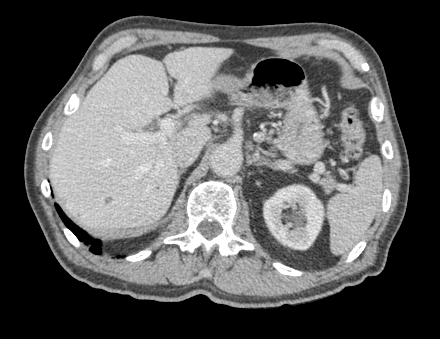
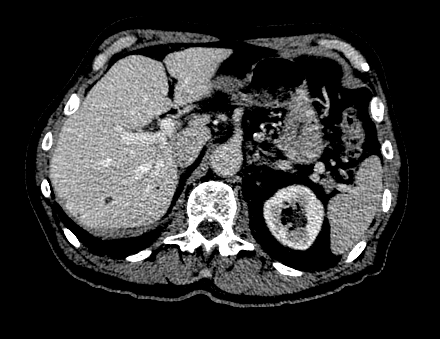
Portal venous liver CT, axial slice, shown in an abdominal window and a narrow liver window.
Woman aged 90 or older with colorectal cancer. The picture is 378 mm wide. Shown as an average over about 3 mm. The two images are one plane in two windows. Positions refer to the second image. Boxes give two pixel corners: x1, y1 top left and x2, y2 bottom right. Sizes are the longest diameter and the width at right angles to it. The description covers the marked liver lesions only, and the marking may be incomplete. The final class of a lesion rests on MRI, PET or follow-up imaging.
- Findings: This slice shows three marked liver lesions. (1) Hypoattenuating lesion, 7 mm, in the right liver lobe, within x1=105 y1=196 x2=111 y2=203. (2) 4 mm hypoattenuating focal lesion in the right lobe, within x1=76 y1=212 x2=80 y2=216. (3) 6 by 3 mm hypoattenuating lesion in the right lobe, within x1=155 y1=185 x2=161 y2=188.
- Appearance: They are under 1 cm, too small to characterize on CT.
- Impression: Multiple liver lesions in the right lobe, up to 7 mm here. All are hypoattenuating to the liver.
- Outcome: All of them were classed as benign on MRI, PET or follow-up.